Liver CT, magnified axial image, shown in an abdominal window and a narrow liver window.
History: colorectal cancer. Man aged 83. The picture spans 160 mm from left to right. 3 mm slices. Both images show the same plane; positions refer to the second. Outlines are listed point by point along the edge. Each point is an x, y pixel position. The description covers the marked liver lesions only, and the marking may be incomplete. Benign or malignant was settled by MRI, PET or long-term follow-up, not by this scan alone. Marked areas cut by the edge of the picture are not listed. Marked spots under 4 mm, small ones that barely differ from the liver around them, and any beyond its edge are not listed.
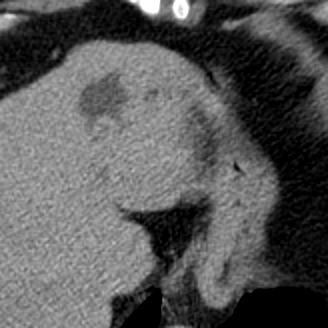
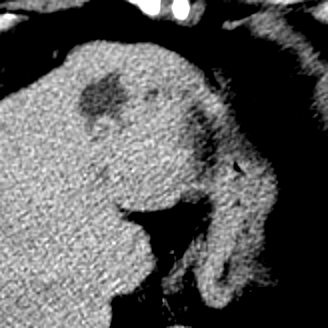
Findings: This slice shows at least two marked liver lesions. (1) 33 x 25 mm markedly hypoattenuating lesion in the liver, outline 108,72 123,74 117,81 127,88 125,93 131,99 125,105 117,106 121,108 121,121 104,115 101,119 98,117 95,125 91,126 91,131 88,131 84,127 86,120 78,115 76,109 78,94 92,76 97,80. (2) Hypoattenuating focal lesion, 10 x 6 mm, in the left lobe, outline 152,88 155,88 159,93 156,93 153,99 144,103 142,101 144,90 151,90. Lesion 1 has about 65 HU lower attenuation than the background liver (5 versus 70 HU). It is well circumscribed.
Conclusion: Multiple liver lesions, up to 33 mm here.
Final class: Both proved benign.